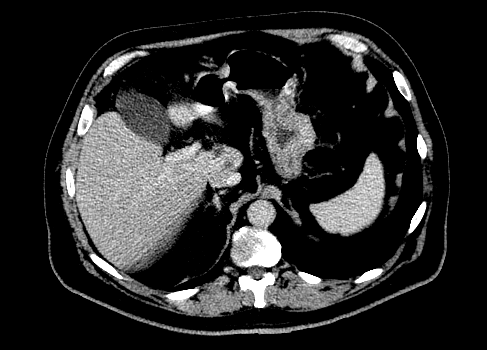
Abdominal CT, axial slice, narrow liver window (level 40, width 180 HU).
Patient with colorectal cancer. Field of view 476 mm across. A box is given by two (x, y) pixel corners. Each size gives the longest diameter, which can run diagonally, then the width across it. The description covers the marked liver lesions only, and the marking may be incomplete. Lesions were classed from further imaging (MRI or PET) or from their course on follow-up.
Two marked liver lesions are seen on this slice. (1) 9 mm hypoattenuating lesion in the liver, within (214, 147)-(223, 154). (2) 9 mm hypoattenuating lesion in the liver, within (224, 161)-(232, 168). Lesion 1 is under 1 cm, too small to characterize on CT. Both proved to be benign.